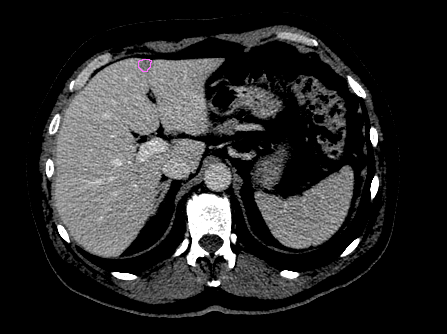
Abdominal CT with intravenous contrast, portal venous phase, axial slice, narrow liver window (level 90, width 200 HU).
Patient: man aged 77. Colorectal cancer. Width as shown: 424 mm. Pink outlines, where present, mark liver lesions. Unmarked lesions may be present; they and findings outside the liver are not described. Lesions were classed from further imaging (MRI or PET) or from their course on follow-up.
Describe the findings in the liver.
This slice shows a rounded hypoattenuating lesion of about 1.1 x 1.0 cm in the liver, subcapsular.
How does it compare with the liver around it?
It measures about 80 HU relative to about 105 HU in the background liver.
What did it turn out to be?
It was classed as benign on MRI, PET or follow-up.